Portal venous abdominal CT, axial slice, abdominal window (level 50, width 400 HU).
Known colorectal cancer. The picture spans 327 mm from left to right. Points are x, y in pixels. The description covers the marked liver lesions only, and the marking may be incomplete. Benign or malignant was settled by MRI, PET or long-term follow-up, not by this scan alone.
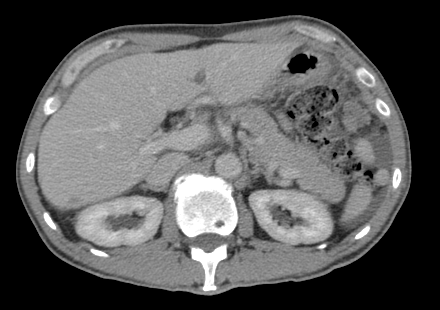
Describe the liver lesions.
A hypoattenuating focal lesion is seen in the right liver lobe; it measures about 1.2 x 0.6 cm on this slice.
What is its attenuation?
It has about 30 HU lower attenuation than the background liver (65 versus 95 HU).
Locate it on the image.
Position: (72, 200).
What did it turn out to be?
Malignant.